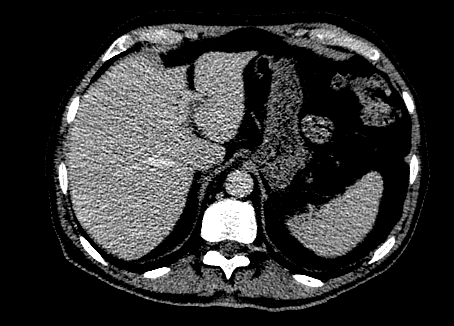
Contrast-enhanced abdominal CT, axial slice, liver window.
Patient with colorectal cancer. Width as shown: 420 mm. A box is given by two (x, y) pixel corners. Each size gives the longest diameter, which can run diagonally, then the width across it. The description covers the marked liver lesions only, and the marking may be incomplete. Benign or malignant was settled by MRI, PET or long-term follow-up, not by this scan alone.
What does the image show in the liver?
No liver lesion was outlined on this slice. The liver measures about 85 HU.